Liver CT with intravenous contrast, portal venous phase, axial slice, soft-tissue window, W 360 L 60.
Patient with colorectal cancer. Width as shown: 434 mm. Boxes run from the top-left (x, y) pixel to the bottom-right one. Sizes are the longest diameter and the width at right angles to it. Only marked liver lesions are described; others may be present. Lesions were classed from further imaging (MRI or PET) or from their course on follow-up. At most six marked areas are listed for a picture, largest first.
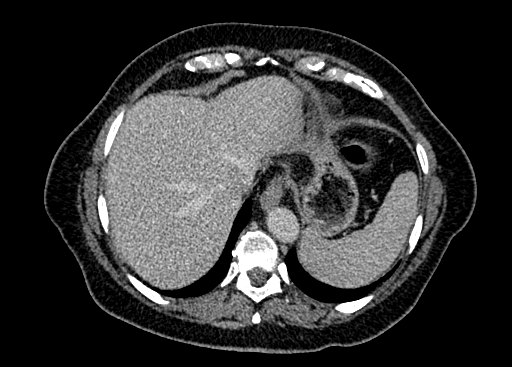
FINDINGS: No focal lesion was marked in the liver shown.